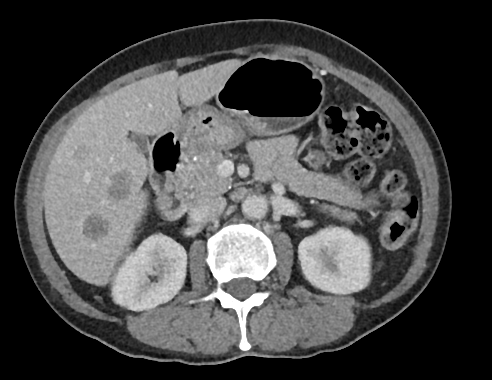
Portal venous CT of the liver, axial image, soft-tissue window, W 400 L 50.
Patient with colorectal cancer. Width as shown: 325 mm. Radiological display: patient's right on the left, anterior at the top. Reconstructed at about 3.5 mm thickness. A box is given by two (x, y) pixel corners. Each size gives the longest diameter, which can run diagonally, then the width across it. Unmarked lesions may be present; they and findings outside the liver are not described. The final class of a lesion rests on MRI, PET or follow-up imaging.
Liver: Three marked liver lesions are seen on this slice. (1) 26 by 21 mm heterogeneous focal lesion in the right lobe, within (107, 165)-(135, 201). (2) Hypoattenuating lesion, 20 by 18 mm, about 50 HU, in the right hepatic lobe, within (82, 211)-(108, 240). (3) 11 by 9 mm hypoattenuating lesion in the right hepatic lobe, about 90 HU, within (73, 144)-(86, 159). Most of lesion 1 measures between 55 and 80 HU, relative to about 105 HU in the background liver.
Summary: Multiple liver lesions in the right lobe, up to 26 mm here.
Outcome: MRI, PET or follow-up imaging showed all of them to be malignant.